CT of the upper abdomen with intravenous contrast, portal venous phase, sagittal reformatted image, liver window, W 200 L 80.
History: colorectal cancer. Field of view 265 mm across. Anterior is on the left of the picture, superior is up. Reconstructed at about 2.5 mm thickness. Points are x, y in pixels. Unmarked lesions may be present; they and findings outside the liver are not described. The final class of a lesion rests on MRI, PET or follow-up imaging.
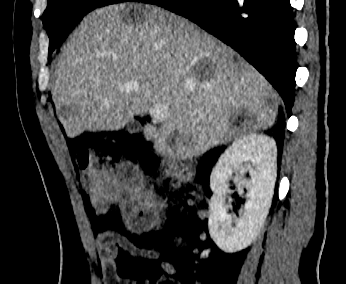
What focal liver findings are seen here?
This plane shows seven marked liver lesions.
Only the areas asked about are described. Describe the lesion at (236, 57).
Hypoattenuating lesion in the right lobe, posteriorly, subcapsular, about 6 mm. This plane passes through the left margin of the lesion. It was classed as malignant.
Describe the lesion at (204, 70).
Hypoattenuating lesion in the right lobe, about 19 x 15 mm. It measures about 60 HU relative to about 90 HU in the background liver. It was classed as malignant.
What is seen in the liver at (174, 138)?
Hypoattenuating lesion in the right lobe, about 21 x 11 mm. It has about 25 HU lower attenuation than the background liver (60 versus 85 HU). It proved malignant.